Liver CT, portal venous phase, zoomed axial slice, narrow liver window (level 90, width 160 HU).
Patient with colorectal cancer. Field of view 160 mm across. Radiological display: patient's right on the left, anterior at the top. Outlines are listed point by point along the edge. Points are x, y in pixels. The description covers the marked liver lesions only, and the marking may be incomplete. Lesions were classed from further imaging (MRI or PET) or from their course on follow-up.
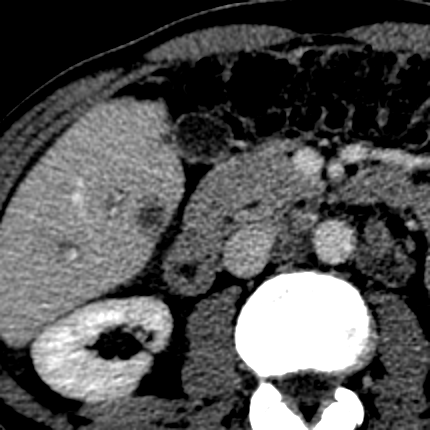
This slice shows two marked liver lesions. (1) Round hypoattenuating focal lesion, 11 by 10 mm, in the right liver lobe, outline 152,200 159,202 165,218 157,229 142,227 138,221 140,208. (2) Hypoattenuating lesion, 5 mm, in the liver, outline 166,132 173,136 171,143 160,141 160,136. Lesion 2 is too small to characterize. Lesion 1 measures about 45 HU relative to about 95 HU in the background liver. Both were classed as malignant.